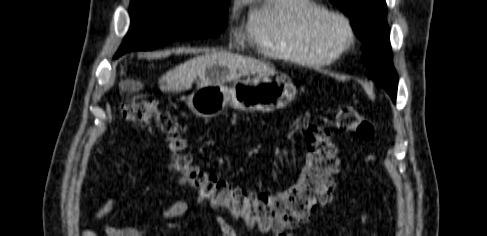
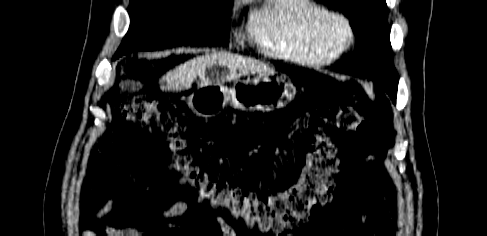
Liver CT, coronal reformatted image, shown in an abdominal window and a narrow liver window.
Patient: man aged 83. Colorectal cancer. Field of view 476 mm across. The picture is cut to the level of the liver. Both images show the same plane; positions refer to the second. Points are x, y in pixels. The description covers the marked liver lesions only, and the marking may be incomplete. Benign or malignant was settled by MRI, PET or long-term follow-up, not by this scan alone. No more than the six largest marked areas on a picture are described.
Two focal liver lesions are marked on this plane. (1) Markedly hypoattenuating lesion, 2.7 x 2.2 cm, in the liver, at (214, 73). (2) 0.6 x 0.4 cm hypoattenuating lesion in the left hepatic lobe, at (237, 71). Lesion 1 has about 65 HU lower attenuation than the adjacent liver (5 versus 70 HU). It is well defined. Both were classed as benign.